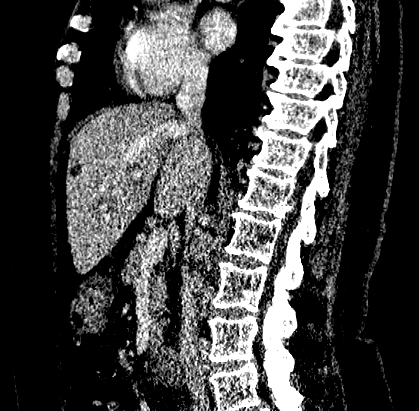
CT of the upper abdomen with intravenous contrast, portal venous phase, sagittal reformatted image, narrow liver window (level 90, width 160 HU).
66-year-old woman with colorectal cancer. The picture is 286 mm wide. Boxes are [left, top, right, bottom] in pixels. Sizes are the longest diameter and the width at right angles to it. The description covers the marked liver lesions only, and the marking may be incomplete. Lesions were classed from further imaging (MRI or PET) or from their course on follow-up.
Description: Hypoattenuating lesion in the left lobe, subcapsular, about 11 by 7 mm. It measures about 30 HU relative to about 100 HU in the background liver. It is well circumscribed. Its bounding box is [68, 164, 82, 173].
Summary: Hypoattenuating lesion of 11 mm in the left lobe.
Outcome: Benign.